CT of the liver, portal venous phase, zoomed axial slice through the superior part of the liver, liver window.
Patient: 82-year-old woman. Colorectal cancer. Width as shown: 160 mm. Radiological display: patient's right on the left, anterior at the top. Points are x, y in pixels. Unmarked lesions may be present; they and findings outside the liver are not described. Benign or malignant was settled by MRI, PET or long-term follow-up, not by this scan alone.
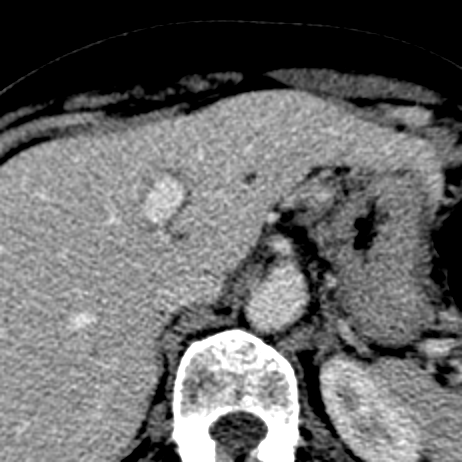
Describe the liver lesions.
There is a hypoattenuating focal lesion in the liver, measuring about 6 mm.
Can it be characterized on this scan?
It is under 1 cm, too small to characterize on CT.
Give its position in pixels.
Position: (248, 179).
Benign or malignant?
On further imaging or long-term follow-up, it proved benign.